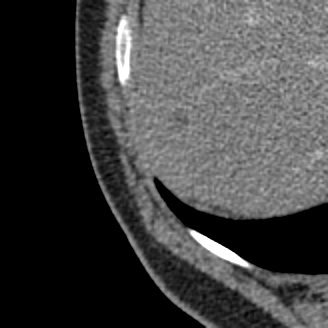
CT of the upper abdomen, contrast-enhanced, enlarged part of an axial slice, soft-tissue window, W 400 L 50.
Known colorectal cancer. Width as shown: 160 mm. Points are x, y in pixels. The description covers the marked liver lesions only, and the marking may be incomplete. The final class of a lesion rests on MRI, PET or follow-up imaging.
- Findings: A hypoattenuating lesion is seen in the right lobe, posteriorly; it measures about 1.4 x 1.0 cm on this slice.
- Appearance: It has about 25 HU lower attenuation than the background liver (25 versus 50 HU).
- Position: (178, 117).
- Impression: Hypoattenuating lesion of 1.4 cm in the right lobe.
- Outcome: It proved benign.